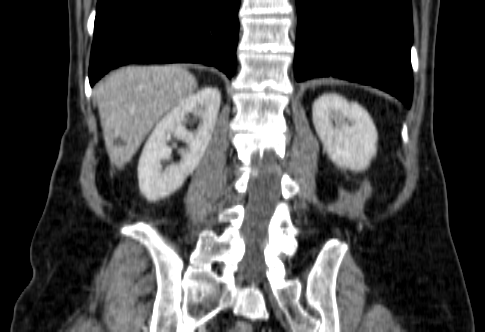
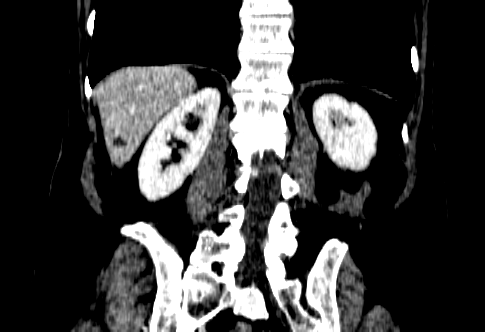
CT of the upper abdomen, portal venous phase, coronal reformatted image, shown in an abdominal window and a narrow liver window.
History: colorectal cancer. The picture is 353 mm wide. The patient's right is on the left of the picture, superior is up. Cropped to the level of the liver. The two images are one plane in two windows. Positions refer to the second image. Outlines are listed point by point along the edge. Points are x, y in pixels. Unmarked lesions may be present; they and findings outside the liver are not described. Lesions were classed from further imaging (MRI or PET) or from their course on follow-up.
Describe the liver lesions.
There is an oval hypoattenuating lesion in the right liver lobe, measuring about 12 x 7 mm.
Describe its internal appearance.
It measures about 30 HU relative to about 95 HU in the background liver. It is well defined.
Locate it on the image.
Its outline runs through (114, 137) (125, 137) (125, 139) (127, 140) (127, 145) (114, 145).
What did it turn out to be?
MRI, PET or follow-up imaging showed it to be benign.